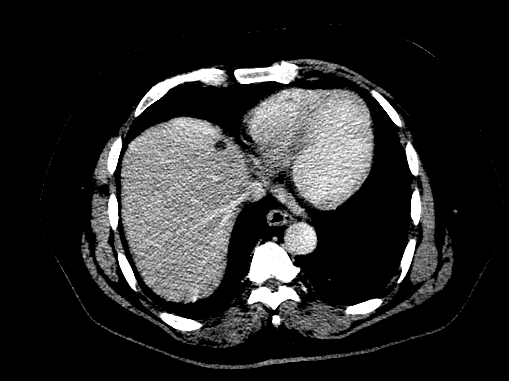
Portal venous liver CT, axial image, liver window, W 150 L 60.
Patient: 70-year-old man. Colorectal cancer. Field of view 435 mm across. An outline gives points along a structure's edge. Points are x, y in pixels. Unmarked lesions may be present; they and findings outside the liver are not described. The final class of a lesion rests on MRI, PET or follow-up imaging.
FINDINGS: This slice shows a round markedly hypoattenuating focal lesion of about 1.2 x 1.1 cm in the liver. It measures about 5 HU relative to about 75 HU in the background liver. It is well circumscribed. Its outline runs through 218,139 225,139 224,140 226,147 222,151 217,152 212,144 214,144.
Conclusion: Round markedly hypoattenuating focal lesion in the liver, 1.2 cm on this slice.
Result of further work-up: It proved benign.